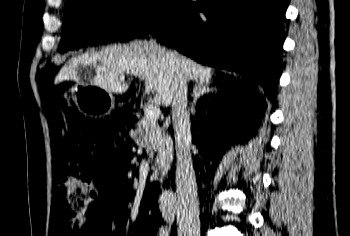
Liver CT, sagittal reformatted image, liver window, W 180 L 40.
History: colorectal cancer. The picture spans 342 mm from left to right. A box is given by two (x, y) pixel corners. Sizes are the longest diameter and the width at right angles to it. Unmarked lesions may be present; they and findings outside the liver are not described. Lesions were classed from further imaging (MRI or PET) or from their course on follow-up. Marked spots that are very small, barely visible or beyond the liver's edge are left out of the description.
Findings: This plane shows at least four marked areas in the liver. Areas 1 and 2 are parts of one outlined lesion. (1) 22 x 20 mm markedly hypoattenuating lesion in the liver, subcapsular, within (75, 63)-(97, 83). (2) 8 mm hypoattenuating lesion in the liver, within (96, 59)-(103, 65). (3) Hypoattenuating lesion, 6 x 4 mm, in the liver, with the plane passing through its right margin, within (149, 90)-(152, 95). (4) Hypoattenuating lesion, 4 mm, in the left hepatic lobe, within (66, 63)-(69, 65). Areas 3 and 4 are under 1 cm, too small to characterize on CT. Area 1 has about 65 HU lower attenuation than the background liver (5 versus 70 HU). It is well defined.
Impression: Multiple liver lesions, up to 22 mm here. All are hypoattenuating to the liver.
Outcome: All of them were classed as benign on MRI, PET or follow-up.